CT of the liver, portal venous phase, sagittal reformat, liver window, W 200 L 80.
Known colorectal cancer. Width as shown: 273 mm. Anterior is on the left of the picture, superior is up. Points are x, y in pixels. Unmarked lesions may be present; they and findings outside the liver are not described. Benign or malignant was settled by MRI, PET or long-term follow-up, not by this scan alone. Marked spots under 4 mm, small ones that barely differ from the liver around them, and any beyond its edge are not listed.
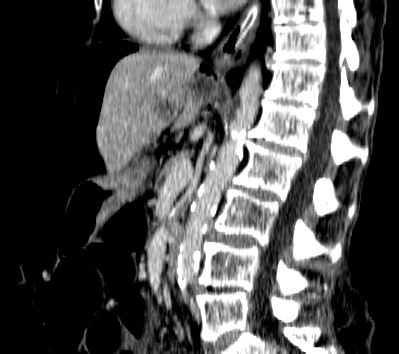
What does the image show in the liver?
At least two marked liver lesions are seen on this plane.
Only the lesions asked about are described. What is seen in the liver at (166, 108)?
Round hypoattenuating lesion in the left hepatic lobe, about 1.5 x 1.4 cm. It measures about 55 HU relative to about 90 HU in the background liver. It was classed as malignant.
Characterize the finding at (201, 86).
Hypoattenuating focal lesion in the liver, subcapsular, about 2.0 x 2.0 cm. It measures about 40 HU relative to about 90 HU in the background liver. It was classed as malignant.